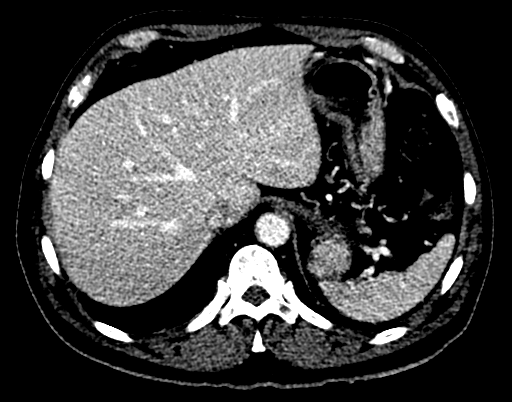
Portal venous liver CT, axial slice, narrow liver window (level 90, width 160 HU).
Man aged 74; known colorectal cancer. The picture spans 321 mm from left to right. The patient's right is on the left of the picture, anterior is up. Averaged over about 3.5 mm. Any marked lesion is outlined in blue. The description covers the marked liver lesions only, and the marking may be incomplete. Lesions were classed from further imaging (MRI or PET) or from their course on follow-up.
No liver lesion was outlined on this slice. Liver attenuation is about 115 HU.